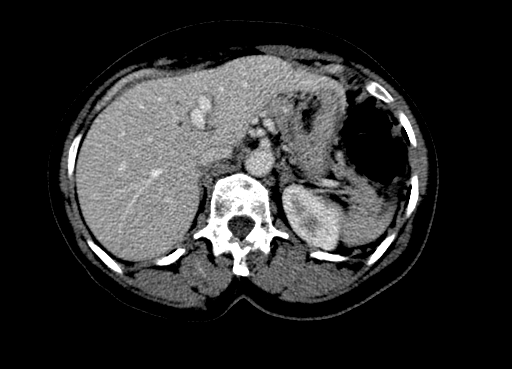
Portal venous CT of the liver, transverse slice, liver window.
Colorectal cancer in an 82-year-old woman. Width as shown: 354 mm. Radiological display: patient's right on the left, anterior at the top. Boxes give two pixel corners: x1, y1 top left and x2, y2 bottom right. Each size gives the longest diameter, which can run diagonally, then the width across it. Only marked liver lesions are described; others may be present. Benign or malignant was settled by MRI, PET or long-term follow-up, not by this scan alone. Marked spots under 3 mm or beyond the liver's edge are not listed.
Description: A hypoattenuating lesion is seen in the left lobe; it measures about 3 mm on this slice. It is too small to characterize on this CT alone. Its bounding box is x1=293 y1=67 x2=296 y2=69.
Conclusion: Hypoattenuating lesion of 3 mm in the left lobe.
Outcome: It was classed as benign on MRI, PET or follow-up.